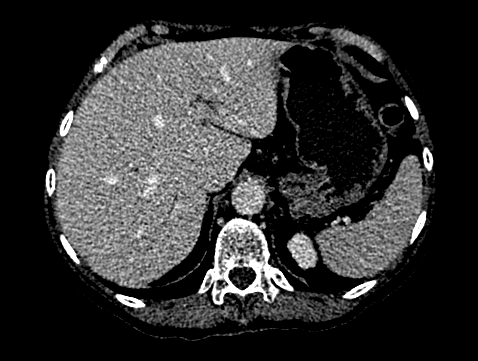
Liver CT with intravenous contrast, portal venous phase, axial image, liver window.
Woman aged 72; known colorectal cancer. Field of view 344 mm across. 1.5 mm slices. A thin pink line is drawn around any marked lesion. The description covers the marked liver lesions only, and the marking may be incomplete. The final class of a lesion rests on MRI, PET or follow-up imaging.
Liver: No focal liver lesion is marked on this slice. The liver measures about 105 HU.